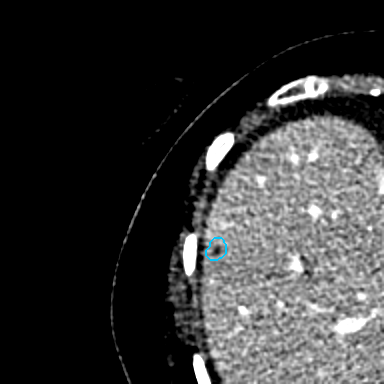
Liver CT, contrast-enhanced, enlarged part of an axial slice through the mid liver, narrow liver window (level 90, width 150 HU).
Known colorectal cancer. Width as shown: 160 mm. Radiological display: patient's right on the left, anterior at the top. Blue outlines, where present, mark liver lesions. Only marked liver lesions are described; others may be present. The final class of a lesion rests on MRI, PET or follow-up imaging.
Hypoattenuating lesion in the right lobe, about 6 by 4 mm. It is under 1 cm, too small to characterize on CT. MRI, PET or follow-up imaging showed it to be benign.